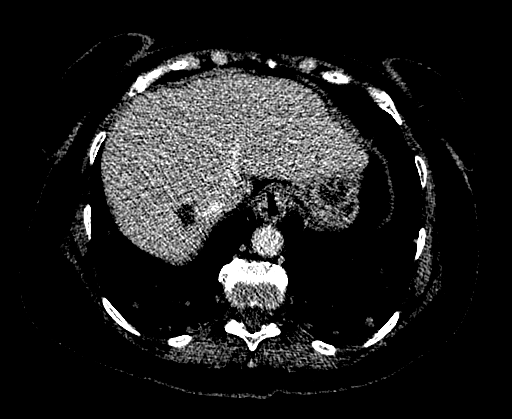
Abdominal CT with intravenous contrast, portal venous phase, three planes through one lesion, liver window, W 160 L 90.
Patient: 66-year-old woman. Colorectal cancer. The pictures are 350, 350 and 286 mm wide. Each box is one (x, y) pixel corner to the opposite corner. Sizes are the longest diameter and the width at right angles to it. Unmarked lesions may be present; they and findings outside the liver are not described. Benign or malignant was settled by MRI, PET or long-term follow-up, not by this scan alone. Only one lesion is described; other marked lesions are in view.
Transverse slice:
There is a hypoattenuating lesion in the right liver lobe, measuring about 16 x 12 mm. It measures about 15 HU relative to about 95 HU in the background liver. It is well circumscribed. Position: (178, 204) to (195, 226).
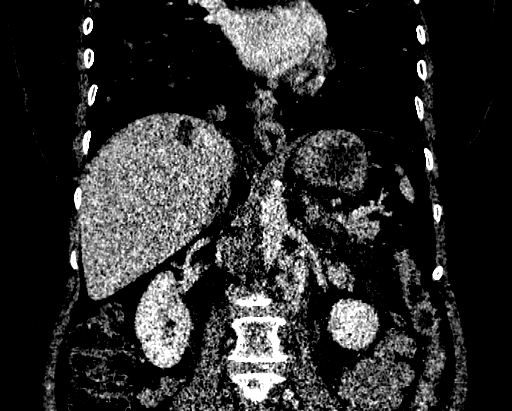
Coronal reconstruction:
20 x 12 mm. Position: (178, 120) to (194, 147).
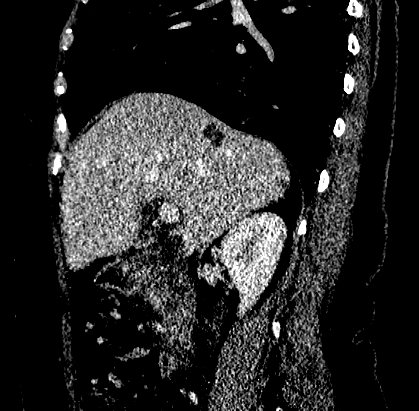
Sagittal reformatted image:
18 x 12 mm. Location on the image: (203, 123) to (223, 147).
Impression: The lesion has a longest axial diameter of 16 mm over all slices and a craniocaudal extent of 20 mm; its volume is about 1.8 mL.
Result of further work-up: Benign.